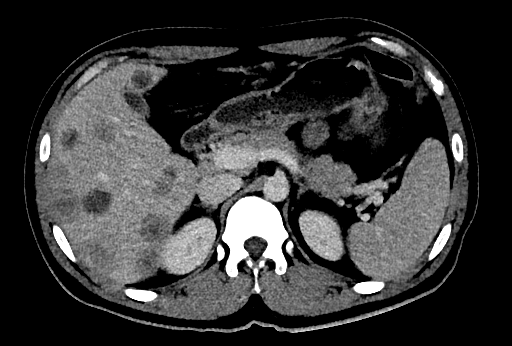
Portal venous abdominal CT, axial image, narrow liver window (level 80, width 200 HU).
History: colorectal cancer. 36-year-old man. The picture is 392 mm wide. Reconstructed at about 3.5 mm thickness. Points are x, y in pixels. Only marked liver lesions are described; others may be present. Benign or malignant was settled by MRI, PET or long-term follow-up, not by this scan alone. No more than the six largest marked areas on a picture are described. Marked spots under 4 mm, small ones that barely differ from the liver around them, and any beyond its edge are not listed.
{"findings": "At least nine marked areas are seen in the liver on this slice. Some of them are parts of one outlined lesion. (1) Mildly hypoattenuating lesion, 4.7 x 2.4 cm, in the right hepatic lobe, at (65, 205). (2) 2.7 x 2.4 cm round mildly hypoattenuating lesion in the right hepatic lobe, posteriorly, at (102, 254). (3) Hypoattenuating focal lesion, 2.2 x 2.0 cm, in the right lobe, posteriorly, at (154, 227). (4) Hypoattenuating lesion, 2.0 x 1.6 cm, in the right hepatic lobe, at (98, 202). (5) 1.8 x 1.6 cm rounded hypoattenuating focal lesion in the right hepatic lobe, at (103, 132). (6) Heterogeneous lesion, 2.5 x 1.4 cm, mostly 40 to 65 HU, in the right lobe, at (163, 187).", "appearance": "Area 1 measures about 60 HU relative to about 75 HU in the background liver.", "impression": "Multiple liver lesions in the right lobe, up to 4.7 cm here.", "outcome": "All of them were classed as malignant on MRI, PET or follow-up."}